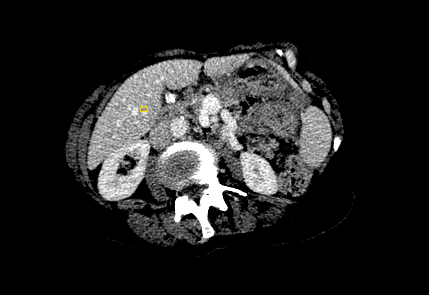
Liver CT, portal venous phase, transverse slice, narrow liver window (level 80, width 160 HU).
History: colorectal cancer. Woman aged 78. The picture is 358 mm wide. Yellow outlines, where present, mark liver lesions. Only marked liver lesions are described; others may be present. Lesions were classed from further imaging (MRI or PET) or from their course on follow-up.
Nearly isoattenuating lesion in the liver, about 3 mm. This slice passes through the superior margin of the lesion. On further imaging or long-term follow-up, it proved malignant.